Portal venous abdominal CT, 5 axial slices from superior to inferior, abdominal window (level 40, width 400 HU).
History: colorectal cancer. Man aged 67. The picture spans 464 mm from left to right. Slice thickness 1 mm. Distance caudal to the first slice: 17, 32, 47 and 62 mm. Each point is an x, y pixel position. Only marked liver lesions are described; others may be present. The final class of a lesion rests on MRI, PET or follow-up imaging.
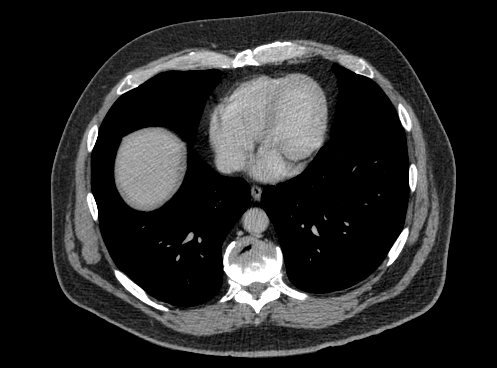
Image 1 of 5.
No focal lesion was marked in the liver shown. Liver attenuation is about 95 HU.
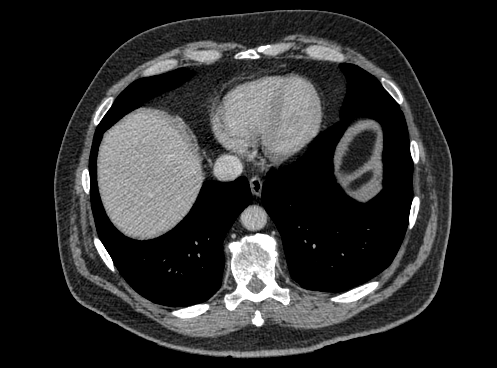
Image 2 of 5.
No liver lesion was outlined on this slice. The liver measures about 90 HU.
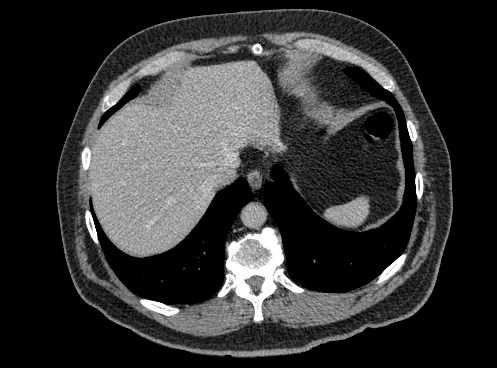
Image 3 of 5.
No focal lesion was marked in the liver shown. Liver attenuation is about 90 HU.
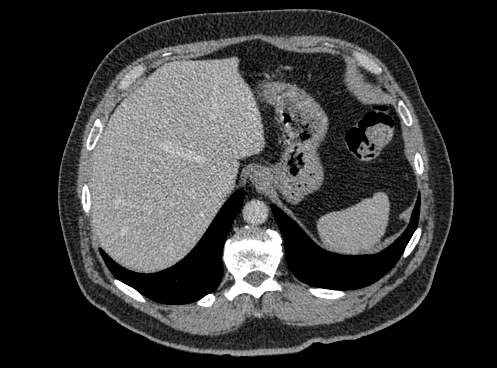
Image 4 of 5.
No liver lesion was outlined on this slice. The liver measures about 90 HU.
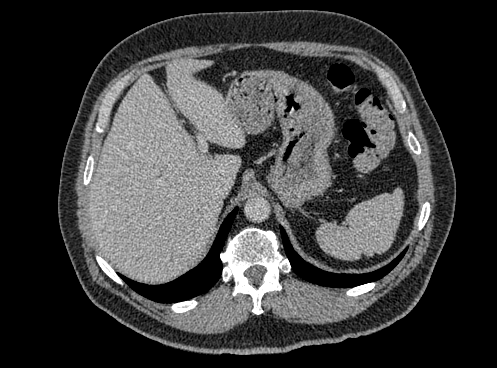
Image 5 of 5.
No liver lesion was outlined on this slice. Liver attenuation is about 90 HU.
Impression: No liver lesion was marked on any slice.